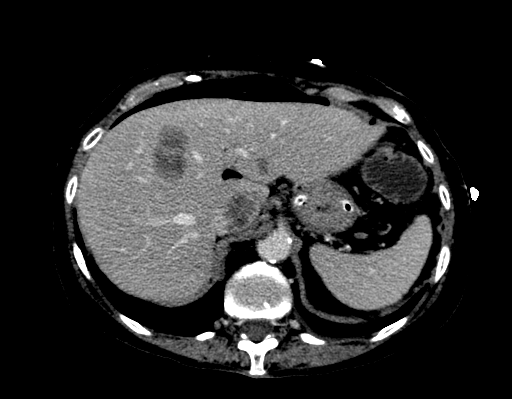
Portal venous CT of the liver, axial, coronal and sagittal views through a lesion, liver window.
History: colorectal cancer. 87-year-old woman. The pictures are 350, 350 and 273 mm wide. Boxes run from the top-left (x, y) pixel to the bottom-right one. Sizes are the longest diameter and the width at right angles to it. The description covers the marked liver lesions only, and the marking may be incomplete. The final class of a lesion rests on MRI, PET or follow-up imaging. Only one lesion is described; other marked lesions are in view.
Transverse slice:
An ovoid hypoattenuating mass lesion is seen in the liver; it measures about 37 by 25 mm on this slice. It has about 40 HU lower attenuation than the background liver (55 versus 95 HU). Its bounding box is (153, 128) to (188, 181).
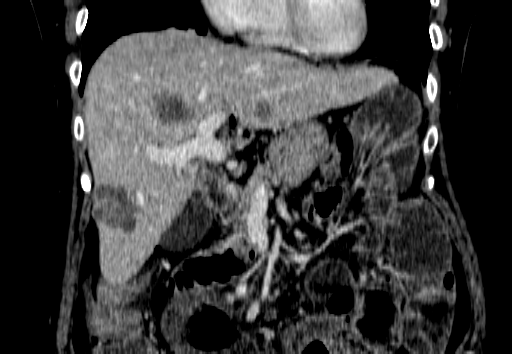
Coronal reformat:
31 by 24 mm. Its bounding box is (152, 88) to (193, 122).
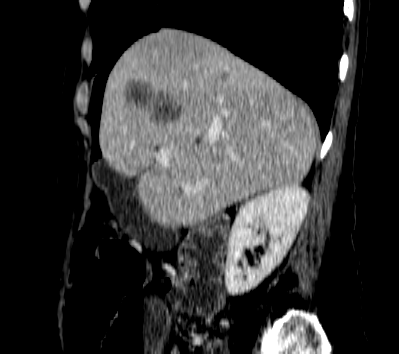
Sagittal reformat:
44 by 26 mm. Location on the image: (126, 79) to (182, 122).
Impression: The lesion has a longest axial diameter of 37 mm over all slices and a craniocaudal extent of 32 mm; its volume is about 14 mL.
Outcome: MRI, PET or follow-up imaging showed it to be malignant.